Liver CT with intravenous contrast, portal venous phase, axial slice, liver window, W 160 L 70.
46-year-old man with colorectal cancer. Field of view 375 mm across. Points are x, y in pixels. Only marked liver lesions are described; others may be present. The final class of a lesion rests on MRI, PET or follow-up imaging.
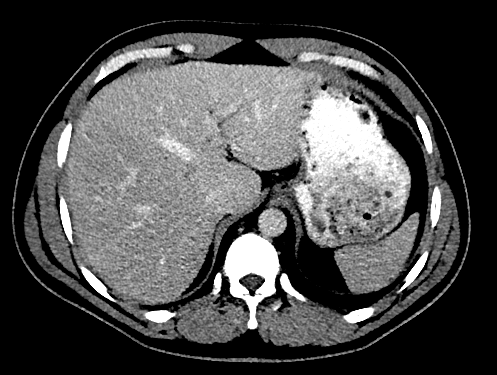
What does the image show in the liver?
Hypoattenuating focal lesion in the liver, about 10 by 6 mm.
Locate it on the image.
It lies at (187, 174).
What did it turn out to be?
It proved benign.